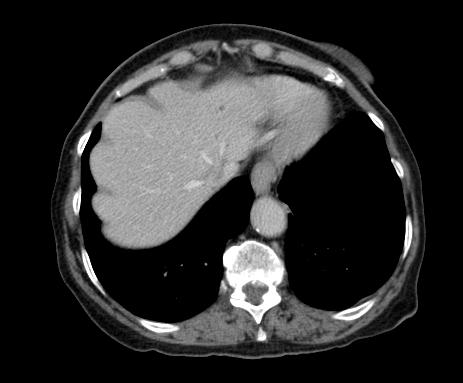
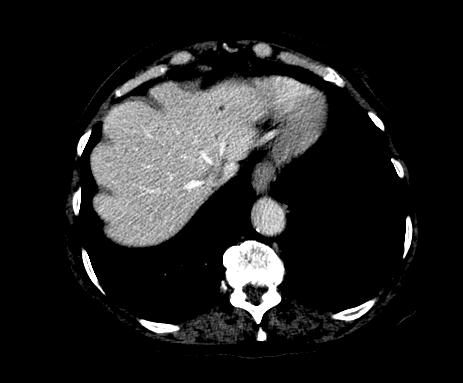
Abdominal CT with intravenous contrast, portal venous phase, transverse slice, shown in an abdominal window and a narrow liver window.
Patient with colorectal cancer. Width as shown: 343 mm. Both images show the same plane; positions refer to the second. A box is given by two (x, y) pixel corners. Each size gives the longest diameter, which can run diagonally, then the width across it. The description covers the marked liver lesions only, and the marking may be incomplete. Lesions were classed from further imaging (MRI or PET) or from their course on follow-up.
Findings: This slice shows a hypoattenuating lesion of about 0.4 cm in the left liver lobe. It is too small to characterize. Location on the image: (218, 106)-(223, 110).
Impression: Hypoattenuating lesion in the left liver lobe, up to 0.4 cm here.
Outcome: On further imaging or long-term follow-up, it proved benign.